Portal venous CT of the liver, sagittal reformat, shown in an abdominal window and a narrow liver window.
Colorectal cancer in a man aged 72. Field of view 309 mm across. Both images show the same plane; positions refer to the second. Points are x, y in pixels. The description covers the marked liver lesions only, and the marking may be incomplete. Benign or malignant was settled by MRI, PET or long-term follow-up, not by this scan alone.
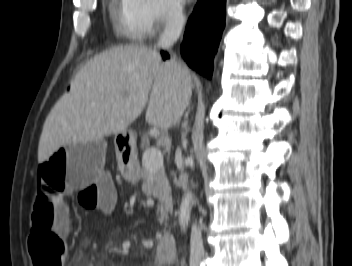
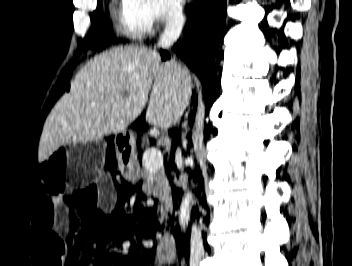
{"findings": "This plane shows a hypoattenuating lesion of about 9 mm in the left hepatic lobe.", "position": "(125, 93).", "impression": "Hypoattenuating lesion in the left hepatic lobe, 9 mm on this plane.", "outcome": "It proved malignant."}